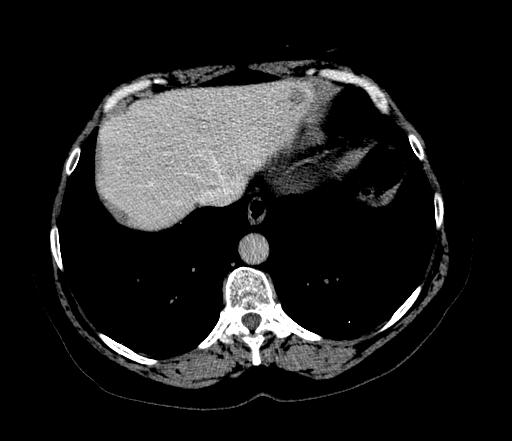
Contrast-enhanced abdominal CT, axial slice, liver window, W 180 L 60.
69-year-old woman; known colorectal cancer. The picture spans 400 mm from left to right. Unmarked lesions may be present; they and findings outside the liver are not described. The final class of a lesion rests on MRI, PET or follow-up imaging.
- Findings: A rounded mildly hypoattenuating focal lesion is seen in the left hepatic lobe; it measures about 16 by 15 mm on this slice.
- Appearance: It measures about 60 HU relative to about 80 HU in the adjacent liver.
- Impression: Rounded mildly hypoattenuating focal lesion in the left hepatic lobe, up to 16 mm here.
- Outcome: It proved malignant.